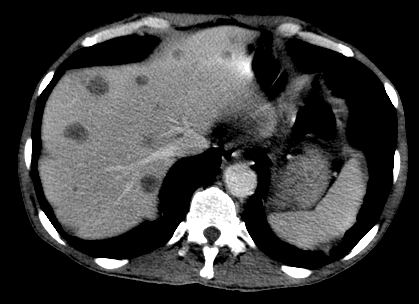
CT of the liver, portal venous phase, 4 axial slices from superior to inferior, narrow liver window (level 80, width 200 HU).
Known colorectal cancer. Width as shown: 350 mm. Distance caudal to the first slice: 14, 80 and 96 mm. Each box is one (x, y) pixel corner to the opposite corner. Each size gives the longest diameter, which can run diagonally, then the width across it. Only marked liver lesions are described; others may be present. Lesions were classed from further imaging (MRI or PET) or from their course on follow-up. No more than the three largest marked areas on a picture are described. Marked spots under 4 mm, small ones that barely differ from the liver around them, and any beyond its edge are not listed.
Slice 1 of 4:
At least eight marked liver lesions are seen on this slice. (1) 19 by 18 mm round hypoattenuating focal lesion in the right lobe, within (86, 75) to (109, 97). (2) 20 by 15 mm oval hypoattenuating lesion in the right hepatic lobe, within (64, 124) to (88, 142). (3) 16 by 15 mm hypoattenuating focal lesion in the right lobe, within (140, 175) to (157, 193). Lesion 1 has about 45 HU lower attenuation than the background liver (45 versus 90 HU). All of them proved malignant.
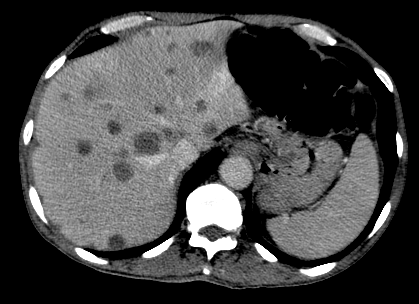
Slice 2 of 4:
This slice shows many marked lesions scattered through the liver. (1) Hypoattenuating focal lesion, 25 by 23 mm, in the liver, within (132, 132) to (160, 156). (2) Oval heterogeneous lesion, 28 by 18 mm, mostly 40 to 70 HU, in the right liver lobe, within (113, 149) to (133, 181). (3) Ovoid hypoattenuating lesion, 22 by 14 mm, in the left lobe, within (190, 40) to (215, 57). Lesion 1 has about 45 HU lower attenuation than the background liver (45 versus 90 HU). Those listed proved malignant.
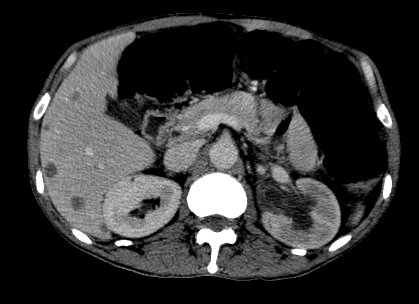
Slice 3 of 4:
Five marked liver lesions are seen on this slice. (1) 12 by 12 mm rounded hypoattenuating focal lesion in the right lobe, within (44, 163) to (57, 177). (2) 11 by 10 mm rounded hypoattenuating lesion in the right hepatic lobe, within (72, 198) to (84, 209). (3) 9 mm hypoattenuating lesion in the right lobe, within (71, 91) to (80, 101). Lesion 1 has about 50 HU lower attenuation than the background liver (40 versus 90 HU). All of them proved to be malignant.
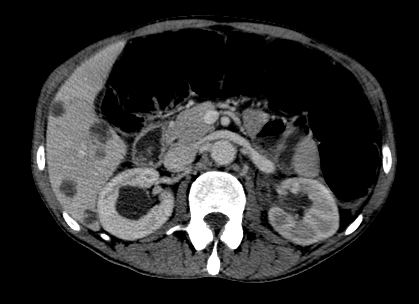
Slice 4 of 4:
This slice shows five marked areas in the liver. Some of them are parts of one outlined lesion. (1) 20 by 17 mm round heterogeneous focal lesion in the right hepatic lobe, within (89, 123) to (113, 144). (2) 16 by 14 mm hypoattenuating focal lesion in the right liver lobe, within (60, 180) to (76, 197). (3) 13 by 11 mm hypoattenuating lesion in the right liver lobe, within (85, 210) to (96, 224). Most of area 1 measures between 25 and 50 HU, relative to about 85 HU in the background liver. All of them were classed as malignant.
Conclusion: Disseminated liver lesions, more than 15 in both lobes. The largest has a longest axial diameter of 50 mm over all slices and a craniocaudal extent of 32 mm; its volume is about 14 mL.
Outcome: Both malignant and benign lesions are among them.